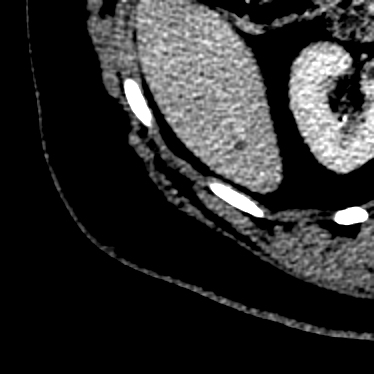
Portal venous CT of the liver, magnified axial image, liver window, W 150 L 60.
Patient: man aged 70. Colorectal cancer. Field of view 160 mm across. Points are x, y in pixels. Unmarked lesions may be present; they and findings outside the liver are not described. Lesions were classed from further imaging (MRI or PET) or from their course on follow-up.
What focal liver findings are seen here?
This slice shows a hypoattenuating focal lesion of about 6 by 4 mm in the right lobe, inferiorly, posteriorly.
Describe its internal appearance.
It is too small to characterize.
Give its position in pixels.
Location on the image: (240, 146).
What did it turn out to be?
It was classed as benign on MRI, PET or follow-up.